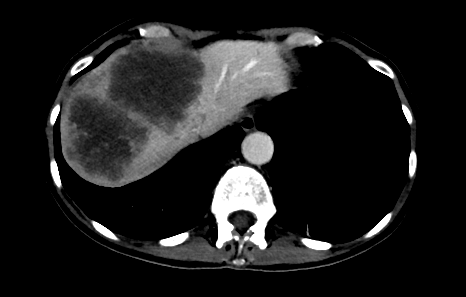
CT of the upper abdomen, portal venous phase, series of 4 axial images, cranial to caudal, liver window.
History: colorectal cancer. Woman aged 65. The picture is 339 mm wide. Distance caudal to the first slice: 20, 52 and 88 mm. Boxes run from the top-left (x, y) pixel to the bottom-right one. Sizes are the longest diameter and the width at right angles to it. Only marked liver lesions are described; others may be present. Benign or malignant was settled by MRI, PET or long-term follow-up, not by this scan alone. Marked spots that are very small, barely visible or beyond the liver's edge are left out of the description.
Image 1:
Heterogeneous lesion mostly in the right hepatic lobe, about 117 by 70 mm. Most of it measures between 25 and 50 HU, relative to about 95 HU in the adjacent liver. Position: (70, 42) to (205, 173). It was classed as malignant.
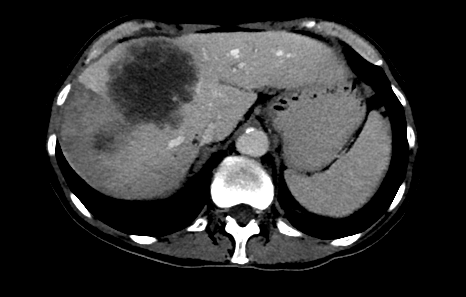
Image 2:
One marked liver lesion is cut in two separate parts on this slice. (1) Heterogeneous lesion, 66 by 60 mm, in the liver, within (112, 39) to (197, 127). (2) Ovoid hypoattenuating lesion, 12 by 8 mm, in the right lobe, within (98, 137) to (113, 146). Part 1's attenuation varies from about 25 to 50 HU, relative to about 105 HU in the background liver. The lesion proved malignant.
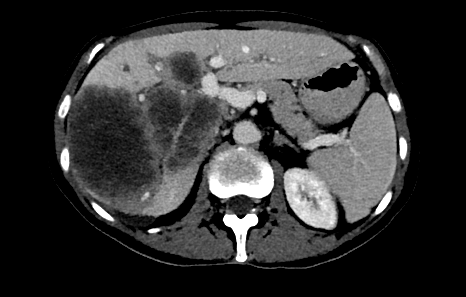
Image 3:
Heterogeneous lesion mostly in the right hepatic lobe, about 124 by 94 mm. Its attenuation varies from about 25 to 60 HU, relative to about 110 HU in the background liver. Position: (69, 52) to (219, 197). It proved malignant.
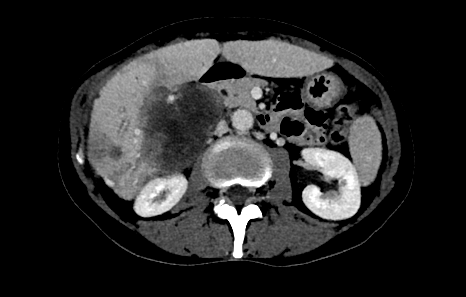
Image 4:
This slice shows two marked areas that are joined on neighboring slices. (1) Heterogeneous mass, 72 by 51 mm, in the liver, within (145, 82) to (223, 170). (2) Round hypoattenuating lesion, 10 by 9 mm, in the right hepatic lobe, within (109, 147) to (122, 158). Most of part 1 measures between 25 and 60 HU, relative to about 105 HU in the background liver. The lesion was classed as malignant.
Conclusion: Partly confluent liver lesions in the right lobe. The largest connected area has a longest axial diameter of 124 mm over all slices and a craniocaudal extent of 142 mm; its volume is about 540 mL.
Outcome: Malignant.